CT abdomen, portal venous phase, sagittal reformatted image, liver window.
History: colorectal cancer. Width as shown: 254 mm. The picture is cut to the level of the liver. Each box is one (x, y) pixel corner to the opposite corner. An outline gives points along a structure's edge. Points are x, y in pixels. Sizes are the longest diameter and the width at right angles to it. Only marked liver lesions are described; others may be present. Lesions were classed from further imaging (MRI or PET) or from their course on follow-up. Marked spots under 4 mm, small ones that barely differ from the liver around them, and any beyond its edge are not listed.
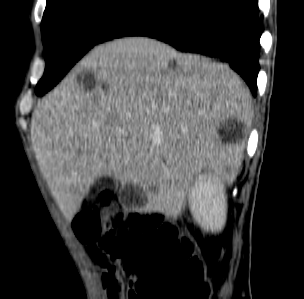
At least four marked liver lesions are seen on this plane. (1) Round heterogeneous focal lesion, 28 by 25 mm, in the right hepatic lobe, within (218, 112) to (244, 143). (2) 33 by 25 mm hypoattenuating lesion in the right lobe, within (122, 184) to (158, 210). (3) Irregular hypoattenuating focal lesion, 29 by 23 mm, in the right lobe, outline 87,67 89,69 94,69 101,84 103,84 104,81 104,83 107,84 107,88 102,88 101,85 100,88 97,89 96,92 98,97 96,99 91,97 90,92 83,90 76,80 77,72 79,72 80,69 86,69. (4) 10 by 8 mm hypoattenuating lesion in the right hepatic lobe, within (168, 57) to (177, 68). Lesion 1 measures mostly 25 to 50 HU, relative to about 85 HU in the background liver. All of them proved malignant.